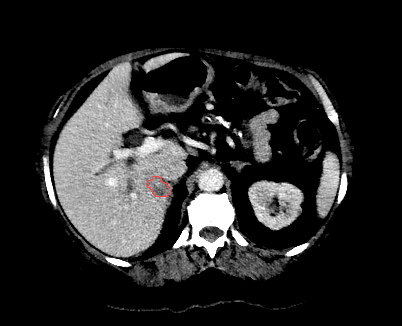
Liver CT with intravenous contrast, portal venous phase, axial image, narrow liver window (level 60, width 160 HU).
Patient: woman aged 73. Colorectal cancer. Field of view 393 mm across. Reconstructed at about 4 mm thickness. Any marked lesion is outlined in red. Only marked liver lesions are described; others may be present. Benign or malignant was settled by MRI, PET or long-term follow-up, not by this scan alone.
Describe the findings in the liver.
This slice shows an ovoid heterogeneous lesion of about 2.3 x 1.4 cm in the liver.
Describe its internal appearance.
Most of it measures between 45 and 75 HU, relative to about 85 HU in the background liver.
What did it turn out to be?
It was classed as benign on MRI, PET or follow-up.